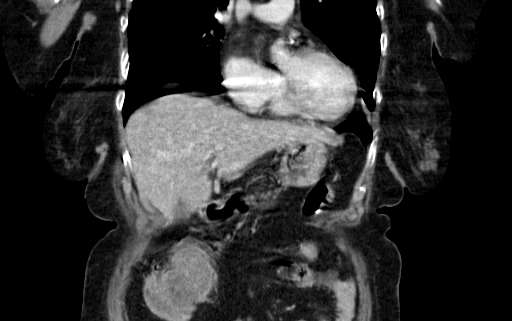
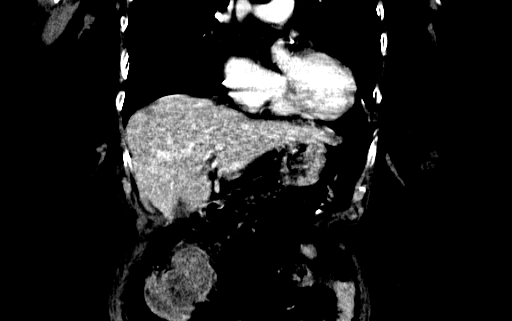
Liver CT, portal venous phase, coronal reformat, soft-tissue window, then liver window.
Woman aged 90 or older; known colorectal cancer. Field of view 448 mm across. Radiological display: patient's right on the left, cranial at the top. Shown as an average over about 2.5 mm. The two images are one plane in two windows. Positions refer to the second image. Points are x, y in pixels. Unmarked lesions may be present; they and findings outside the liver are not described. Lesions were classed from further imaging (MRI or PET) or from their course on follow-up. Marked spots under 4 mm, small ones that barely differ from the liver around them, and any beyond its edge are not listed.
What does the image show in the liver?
No focal liver lesion is marked on this plane.